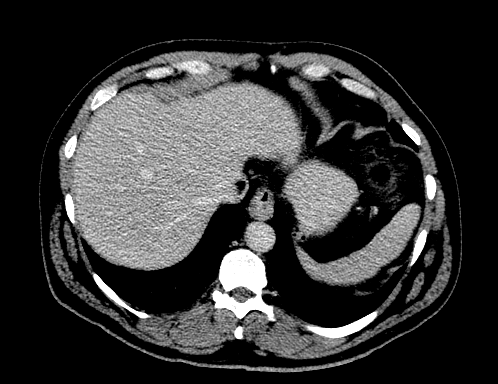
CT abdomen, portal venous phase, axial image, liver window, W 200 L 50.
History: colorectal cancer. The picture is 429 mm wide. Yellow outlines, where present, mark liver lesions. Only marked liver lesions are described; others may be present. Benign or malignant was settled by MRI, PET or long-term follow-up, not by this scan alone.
Findings: No liver lesion was outlined on this slice.